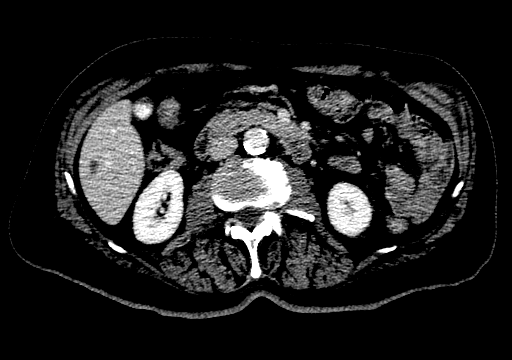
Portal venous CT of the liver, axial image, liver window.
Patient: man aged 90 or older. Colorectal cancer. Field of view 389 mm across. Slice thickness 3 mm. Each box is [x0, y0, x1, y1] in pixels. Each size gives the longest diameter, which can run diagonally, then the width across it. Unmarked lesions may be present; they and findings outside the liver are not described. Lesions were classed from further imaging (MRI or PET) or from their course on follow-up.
Hypoattenuating focal lesion in the right hepatic lobe, about 10 by 4 mm. Location on the image: [91, 160, 96, 172]. It was classed as benign.